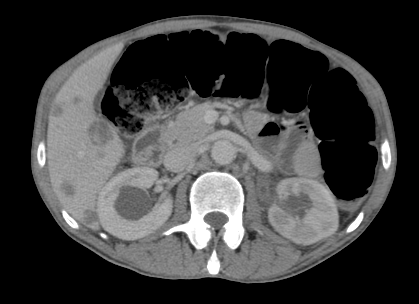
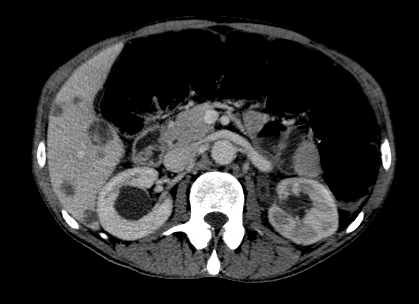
CT abdomen, portal venous phase, axial slice, shown in an abdominal window and a narrow liver window.
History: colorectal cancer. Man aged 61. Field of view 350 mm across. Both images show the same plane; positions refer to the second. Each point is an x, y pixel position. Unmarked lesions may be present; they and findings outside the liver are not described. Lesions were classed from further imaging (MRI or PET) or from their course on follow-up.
FINDINGS: This slice shows six marked areas in the liver. Areas 1 and 6 are parts of one outlined lesion. (1) 2.4 x 2.1 cm heterogeneous focal lesion in the right lobe, at (100, 134). (2) Rounded hypoattenuating lesion, 1.3 x 1.1 cm, about 50 HU, in the right lobe, at (57, 110). (3) 1.2 x 1.1 cm hypoattenuating lesion in the right hepatic lobe, about 40 HU, at (90, 216). (4) 1.1 x 1.0 cm round hypoattenuating focal lesion in the right liver lobe, about 40 HU, at (69, 189). (5) Hypoattenuating lesion, 0.9 cm, in the right hepatic lobe, at (77, 100). (6) Hypoattenuating focal lesion, 0.8 x 0.5 cm, in the right liver lobe, at (100, 154). Most of area 1 measures between 30 and 60 HU, relative to about 85 HU in the background liver.
Conclusion: Multiple liver lesions in the right lobe, up to 2.4 cm here.
Final classification: All of them proved malignant.